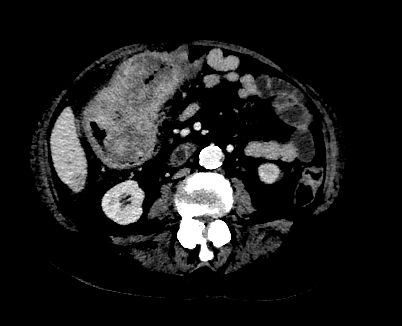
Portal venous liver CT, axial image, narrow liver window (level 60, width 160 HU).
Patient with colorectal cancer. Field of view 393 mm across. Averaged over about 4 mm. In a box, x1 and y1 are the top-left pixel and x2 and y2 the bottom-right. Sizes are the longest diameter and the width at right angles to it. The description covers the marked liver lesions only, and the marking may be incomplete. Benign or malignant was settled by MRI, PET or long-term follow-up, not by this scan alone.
Findings: A hypoattenuating focal lesion is seen in the right liver lobe, subcapsular; it measures about 1.4 x 1.2 cm on this slice. It measures about 65 HU relative to about 90 HU in the background liver. Location on the image: x1=73 y1=174 x2=85 y2=187.
Summary: Hypoattenuating focal lesion of 1.4 cm in the right liver lobe.
Outcome: It was classed as benign on MRI, PET or follow-up.